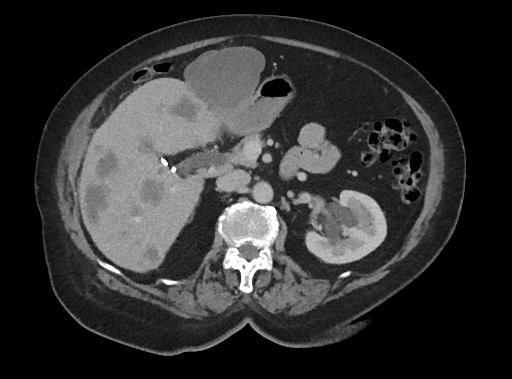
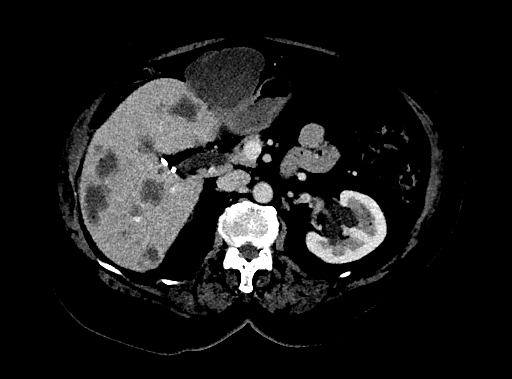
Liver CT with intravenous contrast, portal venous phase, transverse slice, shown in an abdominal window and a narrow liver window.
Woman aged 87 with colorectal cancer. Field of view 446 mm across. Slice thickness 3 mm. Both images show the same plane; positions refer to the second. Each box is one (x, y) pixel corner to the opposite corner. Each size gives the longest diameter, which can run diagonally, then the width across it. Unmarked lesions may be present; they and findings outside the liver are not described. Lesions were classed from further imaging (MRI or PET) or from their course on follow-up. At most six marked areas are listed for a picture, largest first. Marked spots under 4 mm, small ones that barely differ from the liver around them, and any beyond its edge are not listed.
FINDINGS: At least nine marked areas are seen in the liver on this slice. Some of them are parts of one outlined lesion. (1) Markedly hypoattenuating focal lesion, 70 by 52 mm, mostly in the left hepatic lobe, extending to the liver capsule, within (186, 47) to (263, 106). (2) 33 by 22 mm hypoattenuating lesion in the right hepatic lobe, within (85, 185) to (108, 222). (3) Heterogeneous lesion, 32 by 24 mm, mostly 30 to 50 HU, in the right lobe, within (95, 145) to (119, 180). (4) Hypoattenuating lesion, 29 by 24 mm, in the liver, within (168, 96) to (200, 121). (5) 22 by 21 mm hypoattenuating focal lesion in the right lobe, within (141, 180) to (163, 204). (6) 15 by 12 mm hypoattenuating focal lesion in the right liver lobe, within (144, 247) to (159, 262). Area 1's attenuation is about 15 HU; the background liver is about 80 HU.
Conclusion: Multiple liver lesions, up to 70 mm here.
Outcome: On further imaging or long-term follow-up, all of them proved malignant.